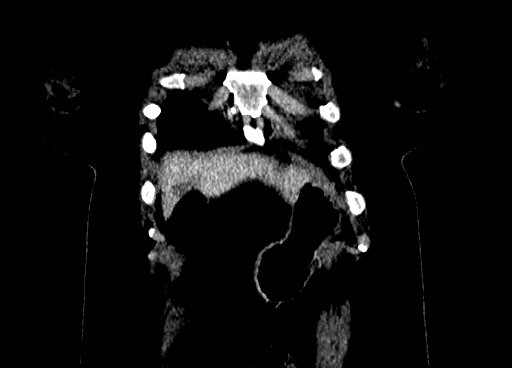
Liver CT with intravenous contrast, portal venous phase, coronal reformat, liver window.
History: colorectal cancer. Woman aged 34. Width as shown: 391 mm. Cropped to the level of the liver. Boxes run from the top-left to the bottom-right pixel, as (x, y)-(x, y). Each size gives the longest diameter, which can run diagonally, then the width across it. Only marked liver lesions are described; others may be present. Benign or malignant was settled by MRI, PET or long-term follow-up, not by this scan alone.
{"findings": "There is a hypoattenuating lesion in the liver, measuring about 1.6 x 0.8 cm.", "appearance": "It measures about 70 HU relative to about 115 HU in the adjacent liver.", "position": "It lies within (174, 181)-(193, 192).", "impression": "Hypoattenuating lesion in the liver, up to 1.6 cm here.", "outcome": "Benign."}